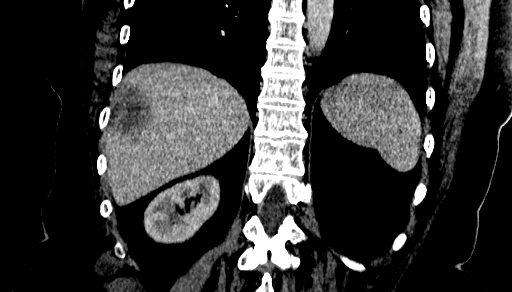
CT of the liver, portal venous phase, coronal reconstruction, liver window, W 150 L 80.
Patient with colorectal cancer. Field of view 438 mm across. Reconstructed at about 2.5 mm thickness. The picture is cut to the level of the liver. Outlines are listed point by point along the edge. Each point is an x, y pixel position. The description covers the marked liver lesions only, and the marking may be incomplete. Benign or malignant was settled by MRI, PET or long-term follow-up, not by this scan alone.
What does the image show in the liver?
Hypoattenuating lesion in the right lobe, about 47 x 38 mm.
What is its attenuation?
It measures about 55 HU relative to about 85 HU in the background liver.
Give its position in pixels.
Its outline runs through (126, 83) (137, 84) (137, 86) (149, 98) (151, 105) (151, 115) (148, 121) (143, 126) (143, 128) (137, 133) (137, 136) (123, 135) (122, 132) (112, 128) (110, 124) (111, 97) (114, 91) (117, 90) (117, 88) (121, 87) (122, 84).
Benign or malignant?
MRI, PET or follow-up imaging showed it to be benign.